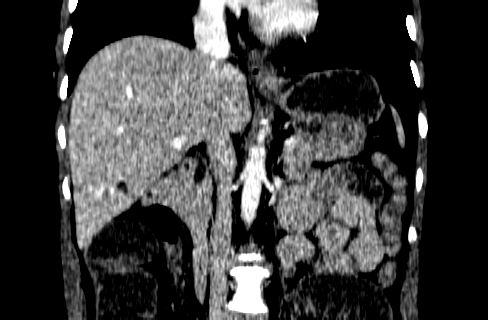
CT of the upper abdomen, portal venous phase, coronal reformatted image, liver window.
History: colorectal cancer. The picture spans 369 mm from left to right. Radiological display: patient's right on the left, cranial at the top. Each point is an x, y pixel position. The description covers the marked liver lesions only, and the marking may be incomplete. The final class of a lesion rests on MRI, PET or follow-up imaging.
- Findings: There is a hypoattenuating lesion in the right hepatic lobe, inferiorly, measuring about 10 x 8 mm.
- Appearance: It has about 70 HU lower attenuation than the background liver (35 versus 105 HU). It is well circumscribed.
- Position: (123, 187).
- Impression: Hypoattenuating lesion in the right hepatic lobe, 10 mm on this plane.
- Outcome: On further imaging or long-term follow-up, it proved benign.